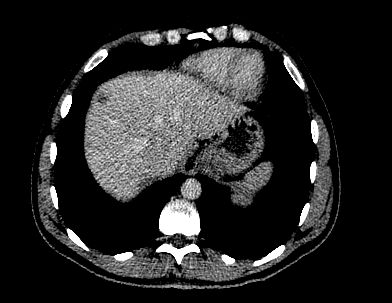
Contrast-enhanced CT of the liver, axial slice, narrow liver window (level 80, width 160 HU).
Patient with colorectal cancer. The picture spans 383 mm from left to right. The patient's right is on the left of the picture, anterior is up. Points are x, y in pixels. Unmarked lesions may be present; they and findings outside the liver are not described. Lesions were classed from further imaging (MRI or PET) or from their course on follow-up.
{"findings": "There is a rounded hypoattenuating focal lesion in the liver, measuring about 1.3 x 1.1 cm.", "appearance": "It measures about 55 HU relative to about 90 HU in the background liver.", "position": "(102, 97).", "impression": "Rounded hypoattenuating focal lesion of 1.3 cm in the liver.", "outcome": "Malignant."}